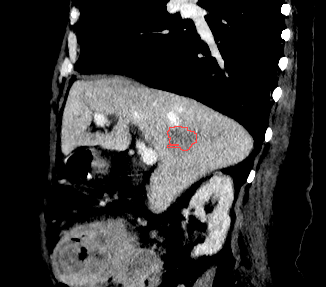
Portal venous abdominal CT, sagittal reformat, liver window, W 160 L 60.
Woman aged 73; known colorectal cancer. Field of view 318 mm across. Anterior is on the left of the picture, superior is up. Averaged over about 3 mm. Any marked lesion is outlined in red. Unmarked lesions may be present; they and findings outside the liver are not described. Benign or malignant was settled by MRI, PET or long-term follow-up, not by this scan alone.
A hypoattenuating lesion is seen in the liver; it measures about 29 by 26 mm on this plane. Its attenuation is about 60 HU; the background liver is about 85 HU. It was classed as benign on MRI, PET or follow-up.